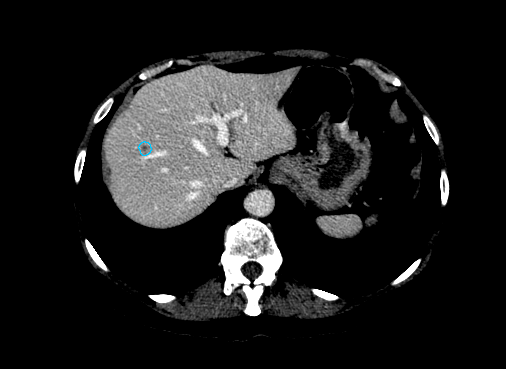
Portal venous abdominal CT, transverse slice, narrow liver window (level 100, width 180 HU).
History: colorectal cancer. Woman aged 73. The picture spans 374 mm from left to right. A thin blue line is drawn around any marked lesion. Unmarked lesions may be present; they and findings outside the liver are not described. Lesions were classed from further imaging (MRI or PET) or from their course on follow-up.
FINDINGS: Hypoattenuating lesion in the right hepatic lobe, about 0.6 cm. It is too small to characterize.
IMPRESSION: Hypoattenuating lesion in the right hepatic lobe, 0.6 cm on this slice.
Outcome: It was classed as benign on MRI, PET or follow-up.